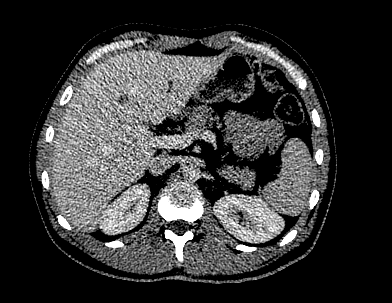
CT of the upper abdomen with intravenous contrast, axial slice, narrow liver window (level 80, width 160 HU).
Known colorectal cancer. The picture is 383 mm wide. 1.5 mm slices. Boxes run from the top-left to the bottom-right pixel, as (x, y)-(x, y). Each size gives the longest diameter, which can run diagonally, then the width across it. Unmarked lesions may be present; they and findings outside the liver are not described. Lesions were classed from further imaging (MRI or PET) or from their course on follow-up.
FINDINGS: This slice shows a hypoattenuating lesion of about 1.1 x 0.9 cm in the liver. It has about 45 HU lower attenuation than the background liver (50 versus 95 HU). Location on the image: (119, 93)-(129, 102).
Summary: Hypoattenuating lesion in the liver, up to 1.1 cm here.
Outcome: It proved malignant.